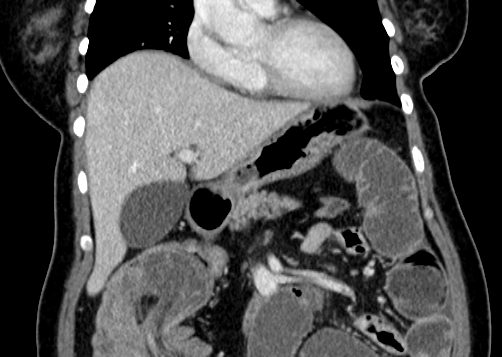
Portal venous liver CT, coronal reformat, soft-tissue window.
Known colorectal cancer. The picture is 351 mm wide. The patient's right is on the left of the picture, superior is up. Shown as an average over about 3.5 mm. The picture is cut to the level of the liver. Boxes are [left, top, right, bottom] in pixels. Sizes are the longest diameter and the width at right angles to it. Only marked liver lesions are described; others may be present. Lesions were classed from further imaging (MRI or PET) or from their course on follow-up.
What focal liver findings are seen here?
No focal liver lesion is marked on this plane. Liver attenuation is about 125 HU.